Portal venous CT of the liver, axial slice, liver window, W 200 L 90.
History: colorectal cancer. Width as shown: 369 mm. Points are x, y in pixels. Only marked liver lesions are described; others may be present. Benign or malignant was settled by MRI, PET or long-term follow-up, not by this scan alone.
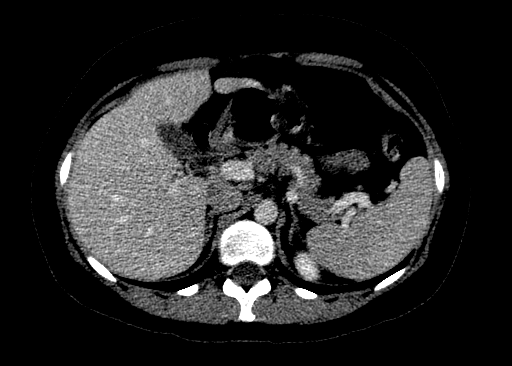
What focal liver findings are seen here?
No liver lesion was outlined on this slice. Liver attenuation is about 105 HU.